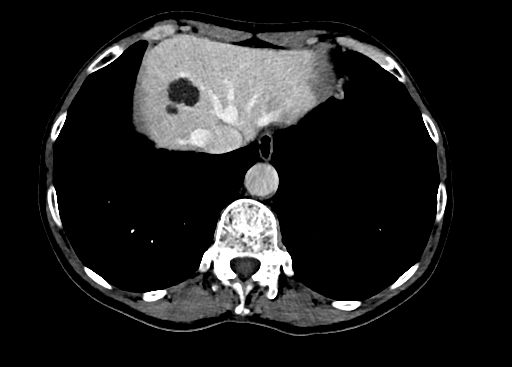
CT of the upper abdomen with intravenous contrast, portal venous phase, axial slice through the superior part of the liver, narrow liver window (level 80, width 200 HU).
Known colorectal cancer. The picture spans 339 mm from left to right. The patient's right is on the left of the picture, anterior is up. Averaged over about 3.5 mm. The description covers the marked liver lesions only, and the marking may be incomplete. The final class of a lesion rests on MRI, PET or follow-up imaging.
Description: Markedly hypoattenuating lesion in the liver, about 26 by 22 mm. It measures about 10 HU relative to about 115 HU in the background liver. It is well defined.
Summary: Markedly hypoattenuating lesion in the liver, 26 mm on this slice.
Outcome: It was classed as benign on MRI, PET or follow-up.